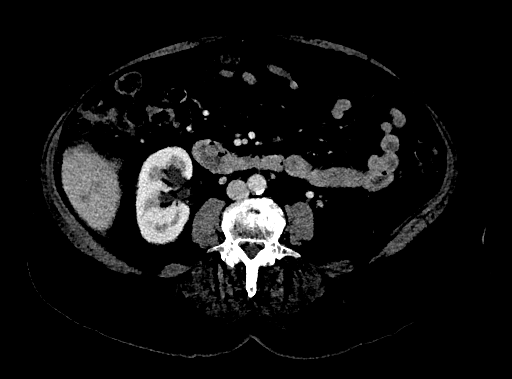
Liver CT, portal venous phase, axial slice, liver window, W 160 L 70.
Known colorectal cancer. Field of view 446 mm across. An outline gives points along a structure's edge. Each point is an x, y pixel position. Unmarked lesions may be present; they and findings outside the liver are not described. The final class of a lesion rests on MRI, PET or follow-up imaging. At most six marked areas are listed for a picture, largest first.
Two marked liver lesions are seen on this slice. (1) Hypoattenuating lesion, 2.6 x 1.3 cm, in the right liver lobe, subcapsular, with the slice passing through its inferior margin, outline 85,141 88,142 92,147 93,150 90,154 65,154 65,152 72,145 80,144. (2) 0.5 cm hypoattenuating lesion in the right lobe, with the slice passing through its superior margin, outline 83,196 86,196 86,199 83,199 82,198. Lesion 1 measures about 45 HU relative to about 80 HU in the background liver. Both were classed as malignant.